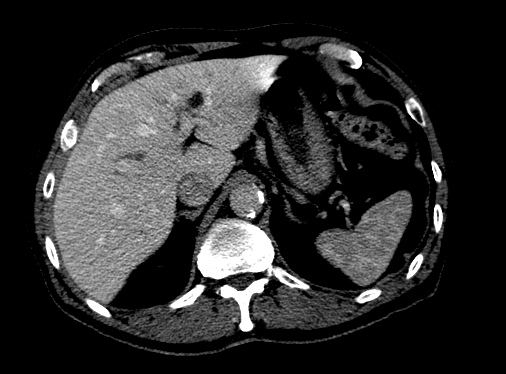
Abdominal CT with intravenous contrast, portal venous phase, three planes through one lesion, liver window.
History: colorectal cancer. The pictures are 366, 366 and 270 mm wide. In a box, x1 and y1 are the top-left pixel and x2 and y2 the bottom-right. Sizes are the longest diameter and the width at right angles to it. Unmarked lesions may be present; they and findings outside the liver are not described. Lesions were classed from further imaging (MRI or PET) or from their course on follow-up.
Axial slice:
A rounded hypoattenuating focal lesion is seen in the left hepatic lobe; it measures about 15 by 12 mm on this slice. It has about 90 HU lower attenuation than the background liver (20 versus 110 HU). Its margin is well defined. Position: x1=185 y1=93 x2=204 y2=110.
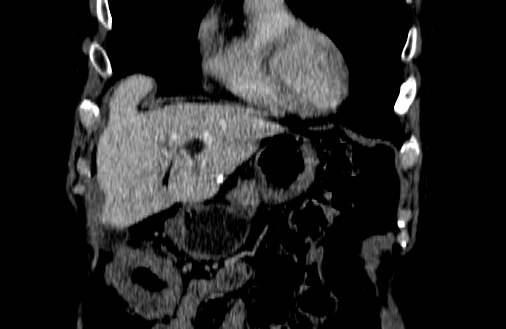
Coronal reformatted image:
15 by 12 mm. It lies within x1=185 y1=136 x2=204 y2=154.
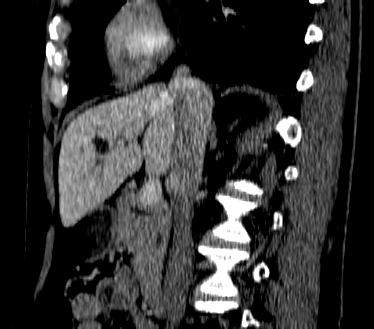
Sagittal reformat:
15 by 11 mm. Location on the image: x1=92 y1=133 x2=110 y2=151.
Summary: The lesion has a longest axial diameter of 15 mm over all slices and a craniocaudal extent of 16 mm; its volume is about 1.2 mL.
Final classification: Benign.